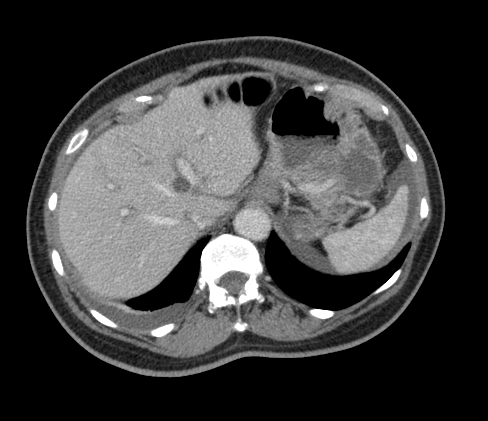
Liver CT, portal venous phase, three planes through one lesion, soft-tissue window, W 400 L 50.
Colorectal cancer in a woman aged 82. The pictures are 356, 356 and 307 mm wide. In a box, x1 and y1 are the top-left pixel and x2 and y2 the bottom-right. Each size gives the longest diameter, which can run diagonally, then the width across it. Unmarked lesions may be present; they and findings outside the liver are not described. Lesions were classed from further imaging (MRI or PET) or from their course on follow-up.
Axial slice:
There is a markedly hypoattenuating lesion in the liver, measuring about 15 x 12 mm. It measures about 10 HU relative to about 100 HU in the background liver. Its margin is well defined. Position: x1=171 y1=176 x2=191 y2=192.
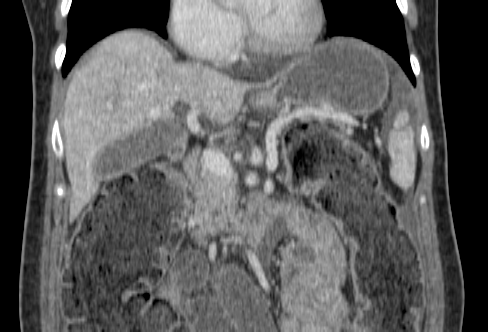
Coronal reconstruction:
15 x 12 mm. Location on the image: x1=171 y1=102 x2=191 y2=117.
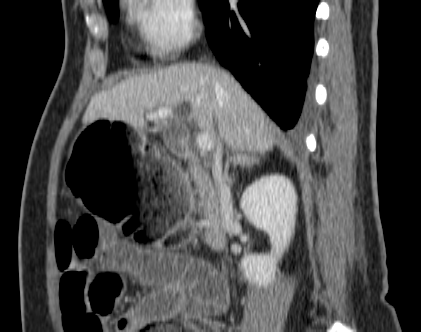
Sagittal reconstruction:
13 x 12 mm. It lies within x1=176 y1=102 x2=191 y2=117.
Summary: Over all its slices, the lesion spans 15 mm transverse, 13 mm anteroposterior and 12 mm craniocaudal, volume about 1 mL.
Result of further work-up: Benign.